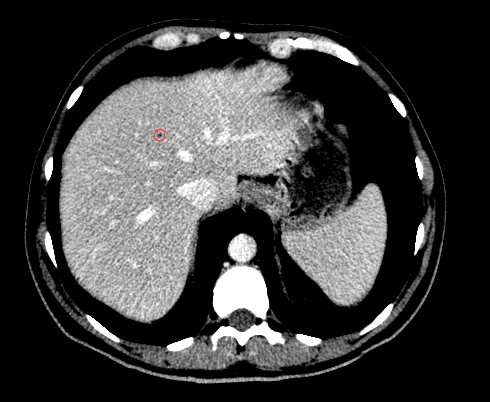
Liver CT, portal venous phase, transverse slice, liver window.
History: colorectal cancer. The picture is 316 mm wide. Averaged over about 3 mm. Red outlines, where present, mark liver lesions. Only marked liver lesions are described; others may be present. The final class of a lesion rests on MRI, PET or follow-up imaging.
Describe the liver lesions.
A hypoattenuating lesion is seen in the liver; it measures about 4 mm on this slice.
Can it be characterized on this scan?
It is too small to characterize.
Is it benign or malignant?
It was classed as benign on MRI, PET or follow-up.